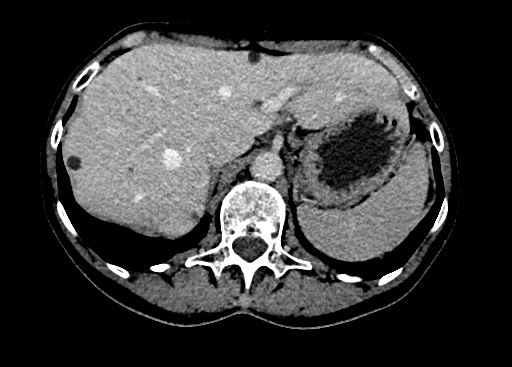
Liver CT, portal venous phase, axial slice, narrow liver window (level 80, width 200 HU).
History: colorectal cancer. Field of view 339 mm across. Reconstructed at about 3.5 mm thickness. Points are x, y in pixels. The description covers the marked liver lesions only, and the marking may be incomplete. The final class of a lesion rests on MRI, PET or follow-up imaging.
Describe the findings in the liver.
Five marked liver lesions are seen on this slice.
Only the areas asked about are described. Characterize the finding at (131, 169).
Hypoattenuating lesion in the right lobe, about 6 mm. It is too small to characterize. On further imaging or long-term follow-up, it proved benign.
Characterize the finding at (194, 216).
Hypoattenuating focal lesion in the liver, subcapsular, about 10 x 7 mm. This is a slice through the superior margin of the lesion. It was classed as benign.
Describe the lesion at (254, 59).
Hypoattenuating focal lesion in the left liver lobe, subcapsular, about 8 mm. It is too small to characterize on this CT alone. It proved to be benign.